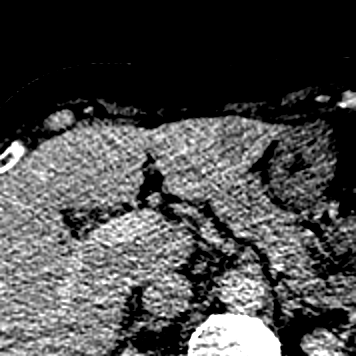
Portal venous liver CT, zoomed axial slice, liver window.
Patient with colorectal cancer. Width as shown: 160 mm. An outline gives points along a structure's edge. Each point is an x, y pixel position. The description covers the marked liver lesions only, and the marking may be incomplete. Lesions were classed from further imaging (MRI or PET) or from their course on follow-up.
This slice shows a mildly hypoattenuating focal lesion of about 29 by 23 mm in the left lobe. Its attenuation is about 85 HU; the background liver is about 95 HU. Its edge follows 228,116 269,124 267,141 251,159 237,167 222,167 214,155 214,132 222,118. It proved to be malignant.